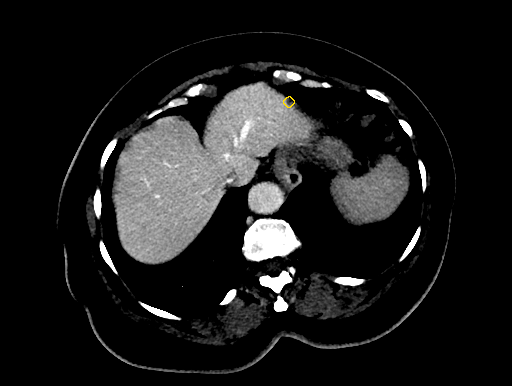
CT of the upper abdomen, portal venous phase, axial image, liver window.
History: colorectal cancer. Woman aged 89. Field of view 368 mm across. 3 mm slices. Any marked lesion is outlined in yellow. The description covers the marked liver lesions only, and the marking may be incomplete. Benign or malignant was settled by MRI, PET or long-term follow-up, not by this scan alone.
Findings: This slice shows a hypoattenuating lesion of about 4 mm in the left liver lobe, subcapsular. It is too small to characterize on this CT alone.
Impression: Hypoattenuating lesion in the left liver lobe, 4 mm on this slice.
Outcome: It was classed as benign on MRI, PET or follow-up.